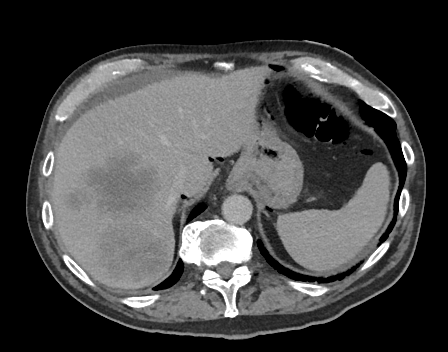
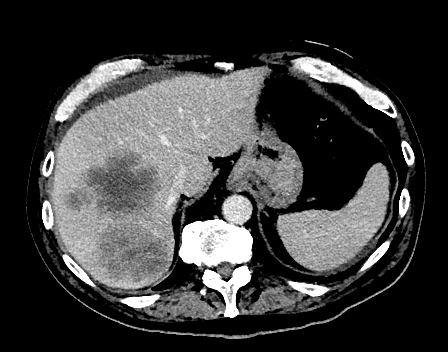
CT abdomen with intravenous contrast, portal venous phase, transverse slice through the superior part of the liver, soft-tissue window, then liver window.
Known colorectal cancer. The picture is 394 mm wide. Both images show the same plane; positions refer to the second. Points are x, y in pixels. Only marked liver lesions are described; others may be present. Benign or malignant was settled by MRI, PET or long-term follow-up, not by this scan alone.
{"findings": "One marked liver lesion is cut in three separate parts on this slice. (1) Heterogeneous mass lesion, 69 x 63 mm, in the right lobe, at (123, 187). (2) Rounded mildly hypoattenuating lesion, 60 x 54 mm, in the right lobe, posteriorly, at (132, 252). (3) Oval hypoattenuating focal lesion, 29 x 20 mm, in the right lobe, at (73, 202).", "appearance": "Part 1's attenuation varies from about 25 to 50 HU, relative to about 75 HU in the background liver.", "outcome": "Malignant lesion."}